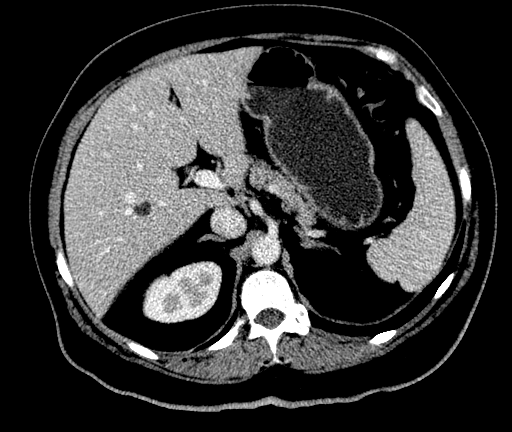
Liver CT, portal venous phase, axial, coronal and sagittal views through a lesion, liver window, W 180 L 60.
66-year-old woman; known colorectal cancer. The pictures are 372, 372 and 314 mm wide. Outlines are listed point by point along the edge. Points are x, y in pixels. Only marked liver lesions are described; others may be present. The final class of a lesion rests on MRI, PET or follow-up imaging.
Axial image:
An ovoid markedly hypoattenuating lesion is seen in the right lobe; it measures about 1.5 x 1.1 cm on this slice. It measures about 15 HU relative to about 90 HU in the background liver. It is well circumscribed. Its edge follows 145,201 151,204 151,212 146,216 138,216 132,208 136,203 137,206 141,202.
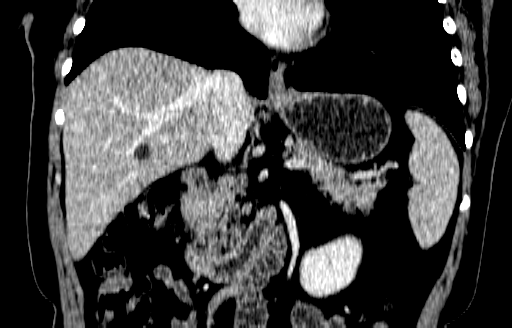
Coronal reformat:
1.6 x 1.2 cm. Its outline runs through 139,143 150,144 147,146 148,151 151,152 148,153 148,159 133,159 133,151 138,148.
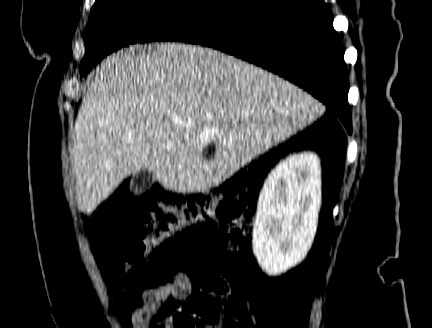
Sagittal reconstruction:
1.6 x 1.0 cm. Its edge follows 207,143 219,144 215,146 216,153 214,154 214,159 202,159 202,149 205,149 207,147.
Impression: Across all its slices, the lesion extends 1.5 cm transverse, 1.4 cm anteroposterior and 1.2 cm craniocaudal, with a volume of about 0.91 mL.
Outcome: It was classed as benign on MRI, PET or follow-up.